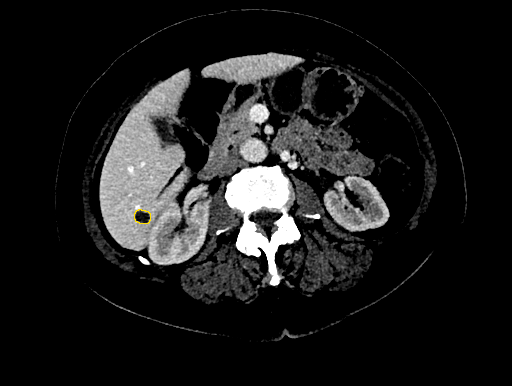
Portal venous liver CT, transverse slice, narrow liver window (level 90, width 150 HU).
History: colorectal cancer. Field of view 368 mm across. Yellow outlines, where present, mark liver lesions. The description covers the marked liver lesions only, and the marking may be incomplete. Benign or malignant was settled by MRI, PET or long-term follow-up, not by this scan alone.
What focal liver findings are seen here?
A hypoattenuating focal lesion is seen in the right lobe; it measures about 1.2 x 0.9 cm on this slice.
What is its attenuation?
Its attenuation is about 25 HU; the background liver is about 115 HU. It is well defined.
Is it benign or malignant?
On further imaging or long-term follow-up, it proved benign.